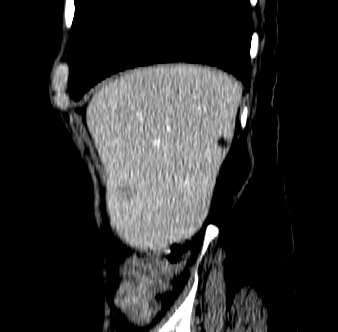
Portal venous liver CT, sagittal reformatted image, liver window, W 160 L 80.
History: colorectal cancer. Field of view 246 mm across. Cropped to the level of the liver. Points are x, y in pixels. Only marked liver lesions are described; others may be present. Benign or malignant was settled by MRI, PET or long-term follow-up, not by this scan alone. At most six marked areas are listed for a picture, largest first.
Findings: Two focal liver lesions are marked on this plane. (1) 14 by 11 mm hypoattenuating lesion in the right hepatic lobe, at (126, 190). (2) Hypoattenuating focal lesion, 9 by 7 mm, in the right hepatic lobe, posteriorly, at (222, 141). Lesion 1 measures about 85 HU relative to about 110 HU in the background liver.
Summary: Two liver lesions in the right lobe, the larger 14 mm on this plane.
Final class: Lesion 1 was malignant; lesion 2 was benign.